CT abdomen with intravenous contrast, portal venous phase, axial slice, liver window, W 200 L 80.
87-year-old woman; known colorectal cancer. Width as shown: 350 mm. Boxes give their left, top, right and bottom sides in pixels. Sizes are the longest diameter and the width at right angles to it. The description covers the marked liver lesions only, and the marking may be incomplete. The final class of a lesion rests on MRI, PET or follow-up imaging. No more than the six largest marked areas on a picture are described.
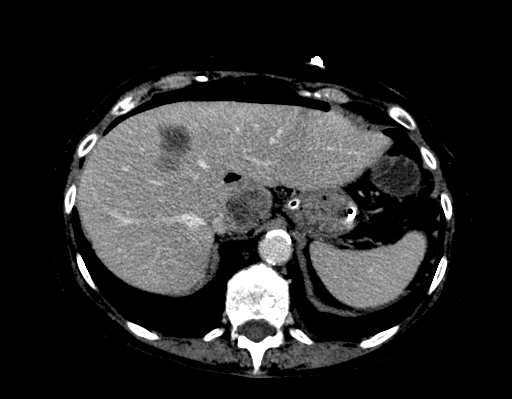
Two marked liver lesions are seen on this slice. (1) 36 by 25 mm heterogeneous lesion in the liver, within left=225, top=187, right=269, bottom=231. (2) 34 by 26 mm heterogeneous mass in the liver, mostly 35 to 65 HU, within left=158, top=126, right=190, bottom=172. Lesion 1's attenuation varies from about 30 to 55 HU, relative to about 85 HU in the background liver. Both were classed as malignant on MRI, PET or follow-up.